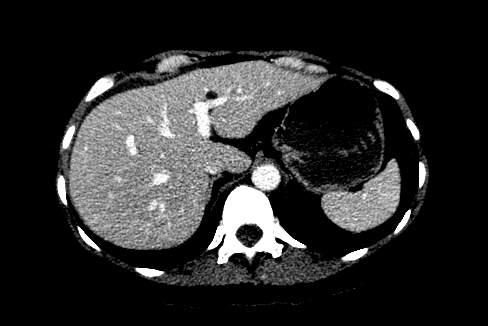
Abdominal CT with intravenous contrast, portal venous phase, axial image, liver window.
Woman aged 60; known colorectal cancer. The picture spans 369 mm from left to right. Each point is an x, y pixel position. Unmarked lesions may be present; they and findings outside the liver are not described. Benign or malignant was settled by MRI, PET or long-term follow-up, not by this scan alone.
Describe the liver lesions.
A hypoattenuating lesion is seen in the liver; it measures about 9 mm on this slice.
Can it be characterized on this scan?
It is too small to characterize.
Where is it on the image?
Position: (211, 95).
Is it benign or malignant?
MRI, PET or follow-up imaging showed it to be benign.